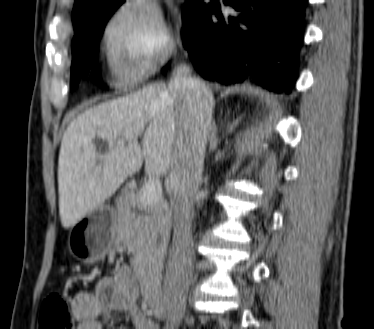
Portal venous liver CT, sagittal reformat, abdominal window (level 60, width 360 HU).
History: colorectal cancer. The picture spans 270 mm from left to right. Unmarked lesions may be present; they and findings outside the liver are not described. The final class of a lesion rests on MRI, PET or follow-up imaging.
- Findings: There is a hypoattenuating lesion in the left liver lobe, measuring about 15 by 11 mm.
- Appearance: It has about 90 HU lower attenuation than the background liver (15 versus 105 HU). It is well circumscribed.
- Impression: Hypoattenuating lesion in the left liver lobe, up to 15 mm here.
- Outcome: It was classed as benign on MRI, PET or follow-up.